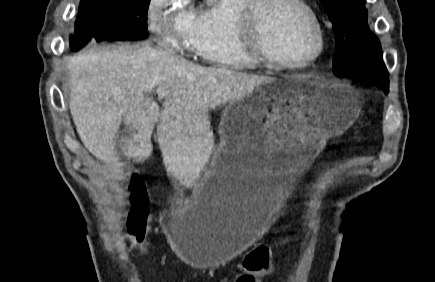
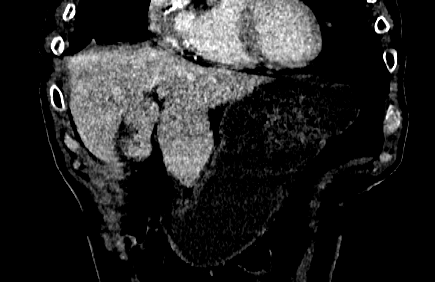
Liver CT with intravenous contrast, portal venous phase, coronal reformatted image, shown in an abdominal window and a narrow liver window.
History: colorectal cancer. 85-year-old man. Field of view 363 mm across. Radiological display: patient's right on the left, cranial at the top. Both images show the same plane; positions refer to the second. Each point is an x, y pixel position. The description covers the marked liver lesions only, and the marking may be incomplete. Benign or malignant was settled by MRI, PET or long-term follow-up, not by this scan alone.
{"findings": "No liver lesion is outlined on this plane. Liver attenuation is about 95 HU."}